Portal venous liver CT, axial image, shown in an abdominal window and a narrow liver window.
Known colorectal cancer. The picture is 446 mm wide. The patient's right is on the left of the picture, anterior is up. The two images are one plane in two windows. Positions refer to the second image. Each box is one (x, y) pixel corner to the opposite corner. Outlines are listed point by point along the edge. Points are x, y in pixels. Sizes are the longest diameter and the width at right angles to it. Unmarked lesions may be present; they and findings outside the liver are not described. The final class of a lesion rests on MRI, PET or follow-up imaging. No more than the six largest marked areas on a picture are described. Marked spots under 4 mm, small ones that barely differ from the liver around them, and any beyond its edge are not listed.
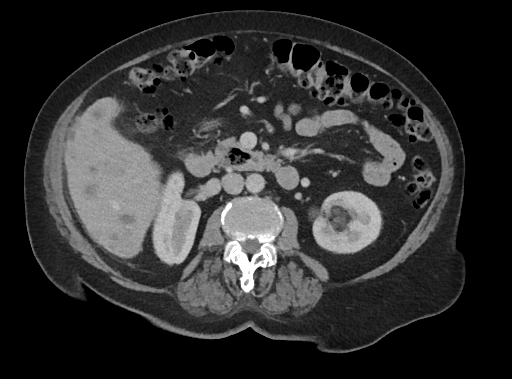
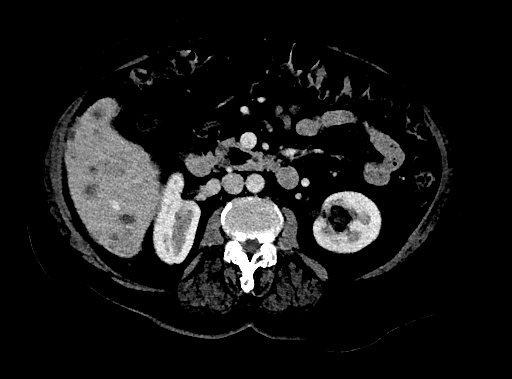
{"findings": "At least six marked liver lesions are seen on this slice. (1) 24 x 8 mm hypoattenuating lesion in the right liver lobe, with the slice passing through its superior margin, outline 76,119 80,119 81,123 78,128 78,133 76,138 70,144 67,141 70,136 70,129. (2) 16 x 11 mm ovoid hypoattenuating focal lesion in the right liver lobe, about 35 HU, within (119, 213) to (136, 225). (3) 13 x 11 mm round hypoattenuating focal lesion in the right hepatic lobe, about 50 HU, within (84, 185) to (97, 197). (4) Hypoattenuating focal lesion, 9 mm, in the right lobe, within (92, 110) to (101, 119). (5) Hypoattenuating focal lesion, 9 mm, in the right liver lobe, within (109, 233) to (118, 241). (6) Hypoattenuating lesion, 6 mm, in the right lobe, within (90, 167) to (95, 171). Lesions 4 and 6 are under 1 cm, too small to characterize on CT.", "appearance": "Lesion 1's attenuation is about 50 HU; the background liver is about 80 HU.", "impression": "Multiple liver lesions in the right lobe, up to 24 mm here. All are hypoattenuating to the liver.", "outcome": "On further imaging or long-term follow-up, all of them proved malignant."}